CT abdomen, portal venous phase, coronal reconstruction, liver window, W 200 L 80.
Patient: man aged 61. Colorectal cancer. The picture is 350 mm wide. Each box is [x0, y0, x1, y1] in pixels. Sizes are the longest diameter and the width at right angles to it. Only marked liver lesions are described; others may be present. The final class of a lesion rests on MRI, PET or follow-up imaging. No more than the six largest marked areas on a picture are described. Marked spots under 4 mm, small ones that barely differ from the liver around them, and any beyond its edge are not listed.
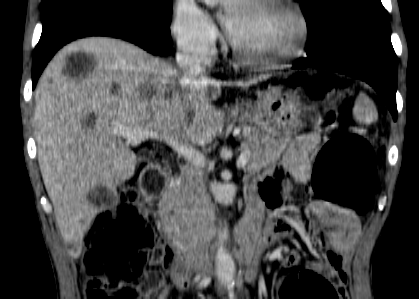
{"findings": "This plane shows at least nine marked liver lesions. (1) Round hypoattenuating lesion, 31 x 29 mm, in the right liver lobe, within [62, 50, 96, 80]. (2) 25 x 22 mm round hypoattenuating lesion in the right liver lobe, within [87, 184, 115, 210]. (3) 22 x 12 mm hypoattenuating lesion in the liver, within [163, 77, 180, 97]. (4) Oval hypoattenuating focal lesion, 18 x 13 mm, in the right hepatic lobe, within [81, 112, 96, 131]. (5) 16 x 14 mm round hypoattenuating lesion in the liver, with the plane passing through its anterior margin, within [140, 79, 155, 97]. (6) 12 x 12 mm hypoattenuating focal lesion in the liver, within [204, 84, 218, 97].", "appearance": "Lesion 1 measures about 35 HU relative to about 90 HU in the background liver.", "impression": "Multiple liver lesions, up to 31 mm here. All are hypoattenuating to the liver.", "outcome": "Those listed proved malignant."}